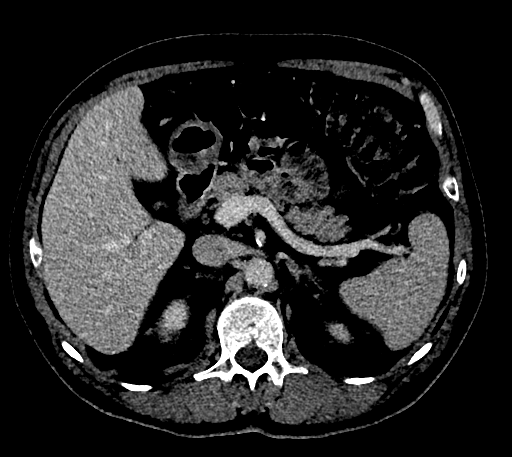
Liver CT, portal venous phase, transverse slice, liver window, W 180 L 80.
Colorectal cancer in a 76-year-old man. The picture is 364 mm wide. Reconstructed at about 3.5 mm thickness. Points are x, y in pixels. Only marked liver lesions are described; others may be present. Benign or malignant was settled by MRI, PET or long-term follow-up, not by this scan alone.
Liver: No focal liver lesion is marked on this slice. The liver measures about 85 HU.